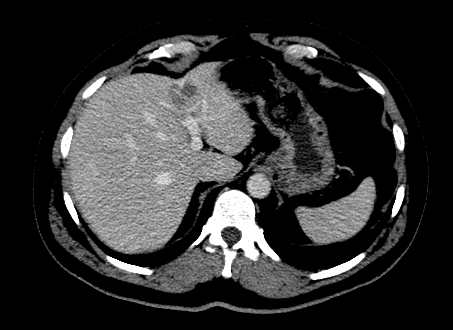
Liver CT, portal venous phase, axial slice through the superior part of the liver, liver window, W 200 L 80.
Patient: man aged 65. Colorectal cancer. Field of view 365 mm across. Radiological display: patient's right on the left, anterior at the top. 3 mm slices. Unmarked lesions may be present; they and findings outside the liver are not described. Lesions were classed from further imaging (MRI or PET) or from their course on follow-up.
Liver: There is a heterogeneous lesion in the liver, measuring about 2.4 x 1.9 cm. It measures mostly 50 to 85 HU, relative to about 95 HU in the background liver.
Impression: Heterogeneous lesion of 2.4 cm in the liver.
Final classification: It proved benign.